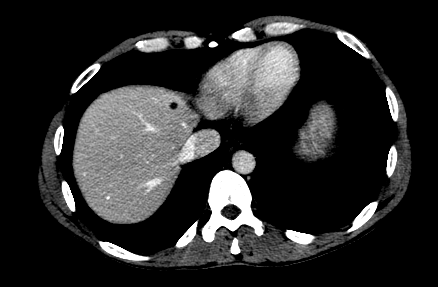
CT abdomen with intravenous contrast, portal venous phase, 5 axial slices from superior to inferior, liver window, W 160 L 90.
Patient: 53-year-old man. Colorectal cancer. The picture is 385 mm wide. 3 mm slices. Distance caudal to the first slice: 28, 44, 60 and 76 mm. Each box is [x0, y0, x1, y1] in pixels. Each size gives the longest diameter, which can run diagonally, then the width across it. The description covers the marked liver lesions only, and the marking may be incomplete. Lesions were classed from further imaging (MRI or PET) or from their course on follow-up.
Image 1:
There is a hypoattenuating lesion in the liver, measuring about 9 mm. It is under 1 cm, too small to characterize on CT. Position: [168, 102, 177, 110].
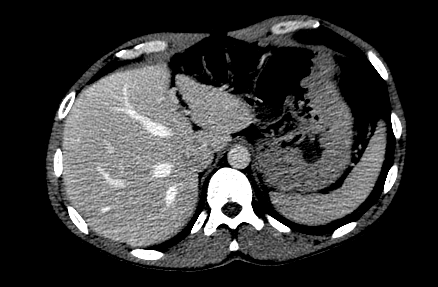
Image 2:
No liver lesion was outlined on this slice.
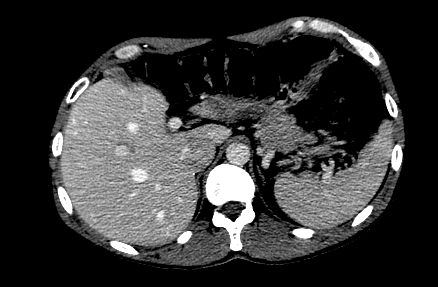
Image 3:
No focal liver lesion is marked on this slice.
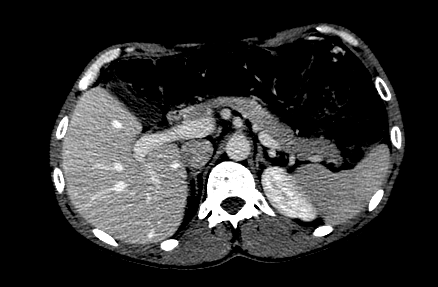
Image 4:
No liver lesion is outlined on this slice.
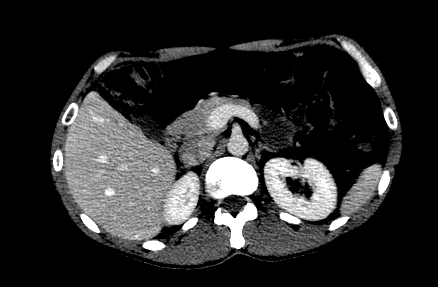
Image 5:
No liver lesion was outlined on this slice.
Impression: One liver lesion is marked in the scan.
Outcome: MRI, PET or follow-up imaging showed it to be benign.